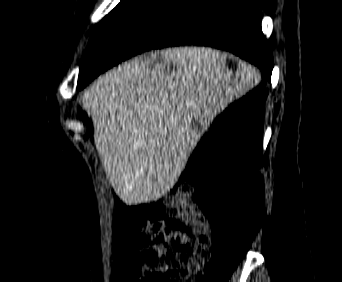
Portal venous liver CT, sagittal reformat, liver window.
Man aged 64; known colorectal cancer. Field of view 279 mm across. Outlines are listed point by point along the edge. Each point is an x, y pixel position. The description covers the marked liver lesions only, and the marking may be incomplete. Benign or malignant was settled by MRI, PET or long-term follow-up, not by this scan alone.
{"findings": "Four focal liver lesions are marked on this plane. (1) Hypoattenuating focal lesion, 1.4 x 1.1 cm, in the right liver lobe, subcapsular, outline 227,56 235,56 239,65 238,70 226,69. (2) Lobulated or irregular hypoattenuating lesion, 2.1 x 0.8 cm, in the right lobe, with the plane passing through its right margin, outline 159,51 162,54 162,60 157,60 156,63 154,63 150,67 142,67 142,66 150,66 151,64 139,62 152,61 155,54 158,54. (3) Hypoattenuating focal lesion, 1.0 x 0.7 cm, in the right hepatic lobe, outline 193,120 200,120 201,129 196,129 196,127 193,126. (4) 0.9 cm hypoattenuating lesion in the right hepatic lobe, with the plane passing through its left margin, outline 170,61 172,61 172,63 175,64 176,66 174,70 166,70 166,66 170,63.", "appearance": "Lesion 1 has about 60 HU lower attenuation than the background liver (40 versus 100 HU).", "impression": "Four liver lesions in the right lobe, the largest 2.1 cm on this plane. All are hypoattenuating to the liver.", "outcome": "All of them were classed as benign on MRI, PET or follow-up."}